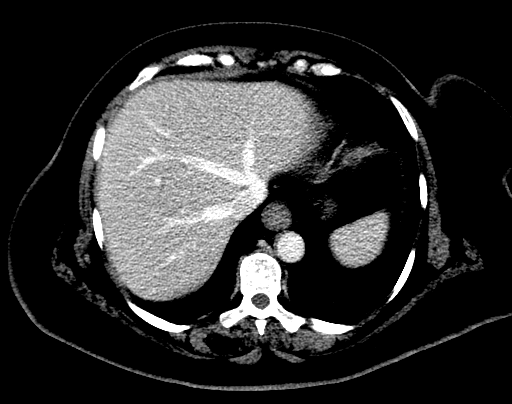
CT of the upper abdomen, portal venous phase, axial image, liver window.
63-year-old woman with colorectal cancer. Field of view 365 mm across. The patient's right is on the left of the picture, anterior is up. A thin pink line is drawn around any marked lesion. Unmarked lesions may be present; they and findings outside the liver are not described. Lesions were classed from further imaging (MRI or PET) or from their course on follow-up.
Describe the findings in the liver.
No liver lesion was outlined on this slice. The liver measures about 100 HU.